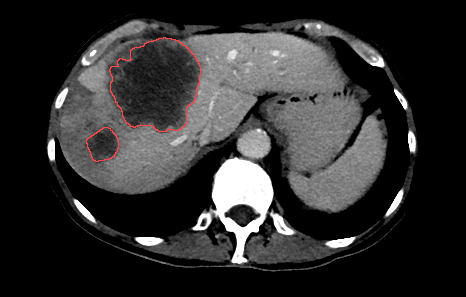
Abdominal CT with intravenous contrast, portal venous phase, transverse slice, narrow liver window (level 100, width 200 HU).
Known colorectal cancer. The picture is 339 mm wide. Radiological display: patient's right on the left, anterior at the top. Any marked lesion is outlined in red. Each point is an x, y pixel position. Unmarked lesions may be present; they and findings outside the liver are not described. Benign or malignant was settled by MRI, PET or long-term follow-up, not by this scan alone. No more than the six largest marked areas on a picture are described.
Findings: One marked liver lesion is cut in two separate parts on this slice. (1) 7.0 x 6.7 cm heterogeneous lesion in the liver, at (154, 88). (2) 2.5 x 2.3 cm rounded hypoattenuating focal lesion in the right lobe, at (103, 145). Part 1's attenuation varies from about 25 to 45 HU, relative to about 105 HU in the background liver.
Outcome: MRI, PET or follow-up imaging showed the lesion to be malignant.